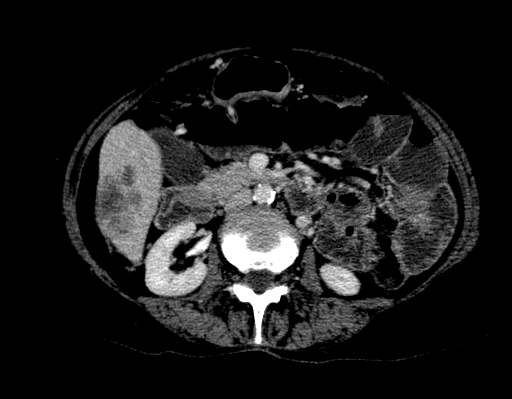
CT of the liver, portal venous phase, transverse slice, liver window.
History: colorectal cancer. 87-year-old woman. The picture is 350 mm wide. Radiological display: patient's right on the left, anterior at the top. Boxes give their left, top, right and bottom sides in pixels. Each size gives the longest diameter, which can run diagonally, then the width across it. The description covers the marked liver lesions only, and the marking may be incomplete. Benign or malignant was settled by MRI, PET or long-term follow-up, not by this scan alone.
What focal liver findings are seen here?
This slice shows a heterogeneous mass of about 4.8 x 3.0 cm in the right liver lobe.
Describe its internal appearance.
Its attenuation varies from about 35 to 75 HU, relative to about 100 HU in the background liver.
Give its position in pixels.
It lies within left=97, top=167, right=141, bottom=235.
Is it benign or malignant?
It proved malignant.